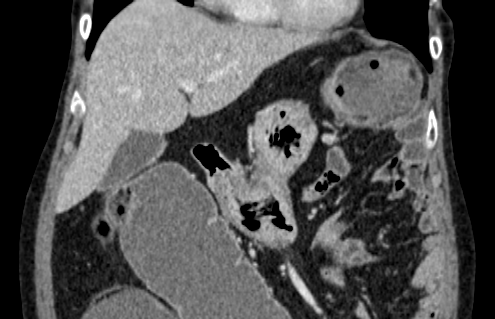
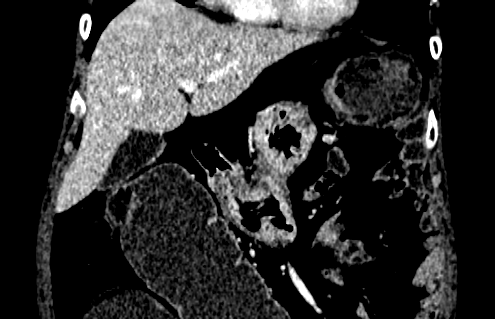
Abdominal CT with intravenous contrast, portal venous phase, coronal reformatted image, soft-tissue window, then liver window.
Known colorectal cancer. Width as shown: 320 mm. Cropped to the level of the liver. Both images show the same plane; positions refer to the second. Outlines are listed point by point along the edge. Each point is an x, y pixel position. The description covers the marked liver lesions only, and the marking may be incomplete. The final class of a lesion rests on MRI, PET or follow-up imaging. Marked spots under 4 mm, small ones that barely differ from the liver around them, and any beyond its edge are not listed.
FINDINGS: No focal lesion was marked in the liver shown. Liver attenuation is about 115 HU.